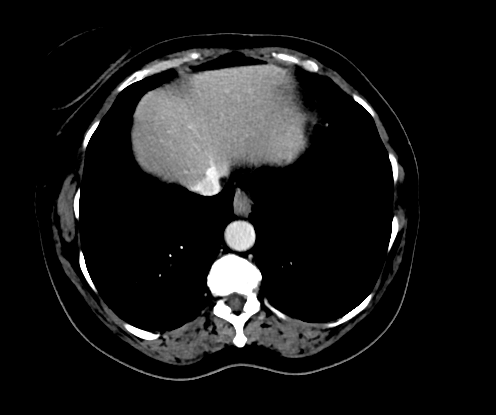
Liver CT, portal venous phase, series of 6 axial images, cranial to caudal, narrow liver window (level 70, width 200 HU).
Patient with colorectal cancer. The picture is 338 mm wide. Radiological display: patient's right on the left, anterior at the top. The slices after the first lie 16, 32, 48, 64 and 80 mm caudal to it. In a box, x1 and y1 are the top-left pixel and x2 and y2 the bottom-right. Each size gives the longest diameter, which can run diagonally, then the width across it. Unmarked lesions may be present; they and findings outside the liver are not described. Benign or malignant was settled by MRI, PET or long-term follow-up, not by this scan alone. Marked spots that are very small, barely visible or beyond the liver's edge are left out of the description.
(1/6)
No focal liver lesion is marked on this slice. The liver measures about 90 HU.
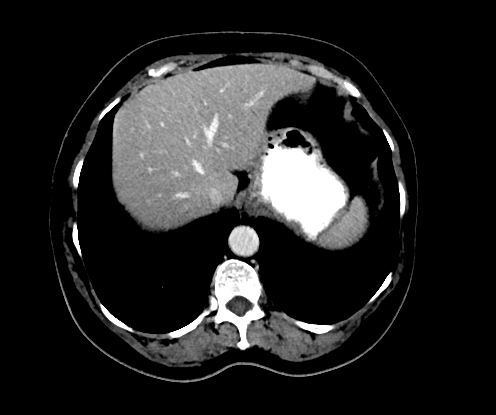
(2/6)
No focal lesion was marked in the liver shown. Liver attenuation is about 90 HU.
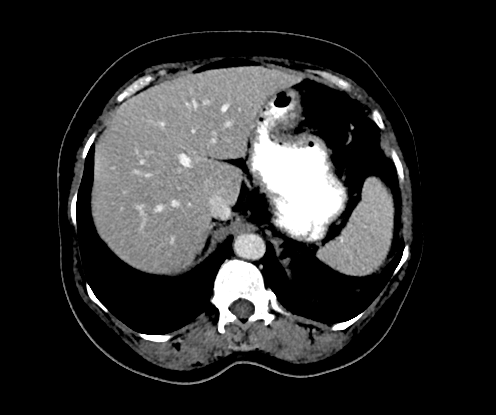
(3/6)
No focal liver lesion is marked on this slice. Liver attenuation is about 85 HU.
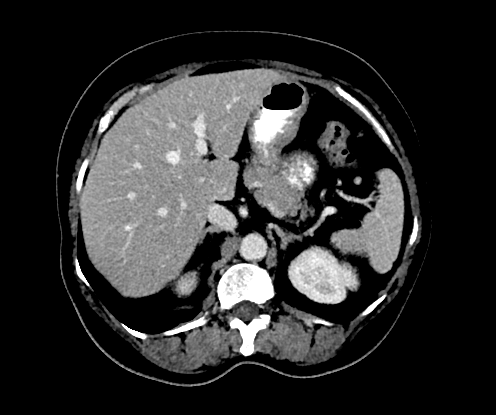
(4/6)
No liver lesion is outlined on this slice. The liver measures about 85 HU.
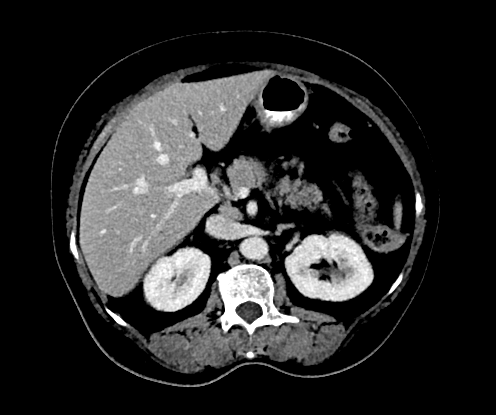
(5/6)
No liver lesion was outlined on this slice. Liver attenuation is about 90 HU.
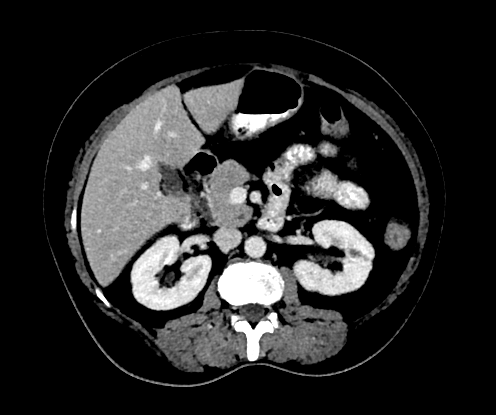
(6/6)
No focal lesion was marked in the liver shown. Liver attenuation is about 95 HU.
IMPRESSION: No liver lesion was marked on any slice.